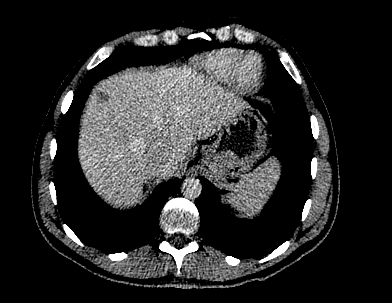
Abdominal CT with intravenous contrast, axial, coronal and sagittal views through a lesion, narrow liver window (level 80, width 160 HU).
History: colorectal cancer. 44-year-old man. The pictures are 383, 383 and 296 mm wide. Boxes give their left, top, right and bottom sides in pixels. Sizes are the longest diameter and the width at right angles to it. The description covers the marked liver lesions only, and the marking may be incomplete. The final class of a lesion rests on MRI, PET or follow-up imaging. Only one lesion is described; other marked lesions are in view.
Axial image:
This slice shows a rounded hypoattenuating lesion of about 1.4 x 1.3 cm in the liver. It has about 30 HU lower attenuation than the background liver (60 versus 90 HU). Its bounding box is left=96, top=89, right=109, bottom=102.
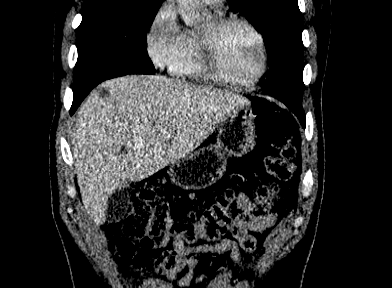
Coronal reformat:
1.4 x 1.2 cm. It lies within left=97, top=87, right=109, bottom=97.
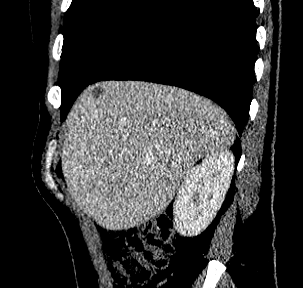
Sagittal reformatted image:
1.5 x 1.0 cm. Position: left=90, top=87, right=103, bottom=97.
Summary: Across all its slices, the lesion extends 1.8 cm transverse, 1.6 cm anteroposterior and 1.1 cm craniocaudal, with a volume of about 1.2 mL.
Outcome: On further imaging or long-term follow-up, it proved malignant.